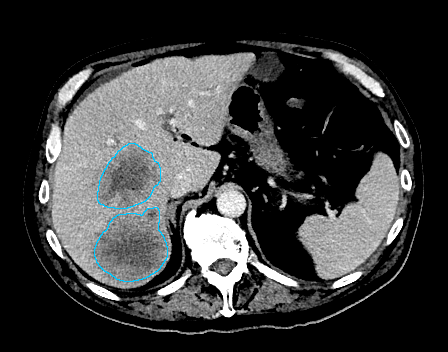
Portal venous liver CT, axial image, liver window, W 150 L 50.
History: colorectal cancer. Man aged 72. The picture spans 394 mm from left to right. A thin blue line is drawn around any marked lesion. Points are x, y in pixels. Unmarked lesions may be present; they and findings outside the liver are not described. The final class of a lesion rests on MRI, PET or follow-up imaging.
This slice shows two marked areas that are joined on neighboring slices. (1) 71 by 59 mm heterogeneous lesion in the right liver lobe, at (132, 248). (2) 62 by 48 mm heterogeneous lesion mainly in the right lobe, mostly 30 to 60 HU, at (129, 179). Part 1 measures mostly 30 to 55 HU, relative to about 70 HU in the background liver. The lesion proved malignant.